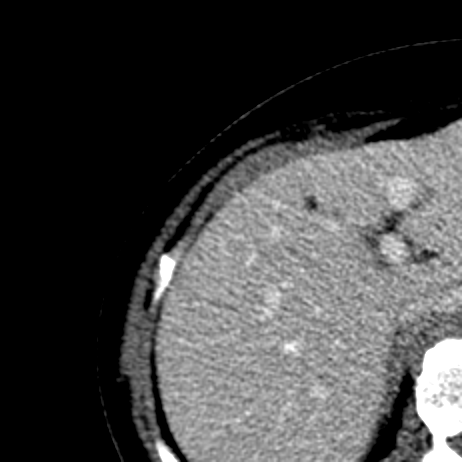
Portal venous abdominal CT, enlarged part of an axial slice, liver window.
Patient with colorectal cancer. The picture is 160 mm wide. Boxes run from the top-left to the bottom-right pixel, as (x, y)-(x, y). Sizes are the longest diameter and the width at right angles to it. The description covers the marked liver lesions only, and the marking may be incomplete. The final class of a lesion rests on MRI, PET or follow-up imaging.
Description: A hypoattenuating lesion is seen in the liver; it measures about 0.6 cm on this slice. It is under 1 cm, too small to characterize on CT. Location on the image: (304, 196)-(319, 211).
Summary: Hypoattenuating lesion in the liver, 0.6 cm on this slice.
Outcome: MRI, PET or follow-up imaging showed it to be benign.